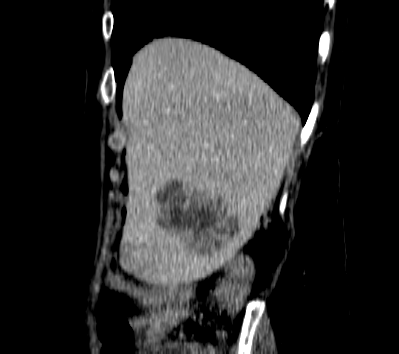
Portal venous abdominal CT, sagittal reconstruction, liver window.
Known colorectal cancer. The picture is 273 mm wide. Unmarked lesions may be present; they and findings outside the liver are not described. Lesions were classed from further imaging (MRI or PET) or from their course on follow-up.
There is a heterogeneous lesion in the right hepatic lobe, measuring about 63 x 44 mm. Its attenuation varies from about 30 to 65 HU, relative to about 95 HU in the background liver. It proved to be malignant.